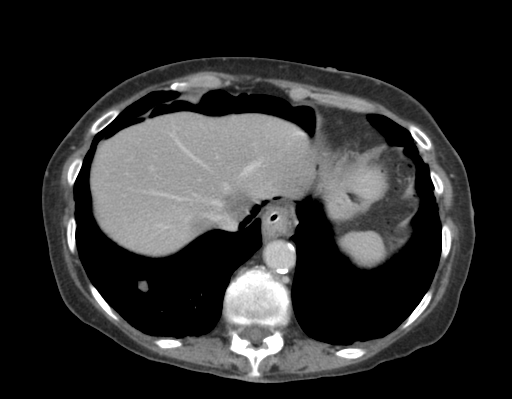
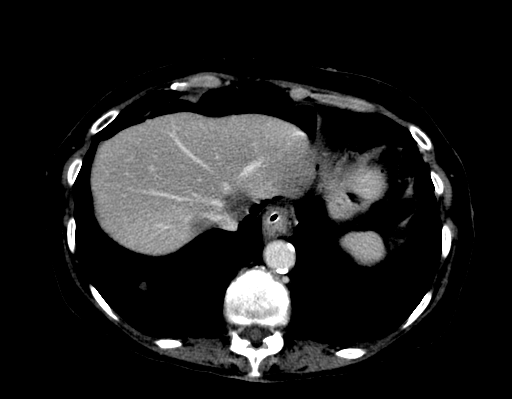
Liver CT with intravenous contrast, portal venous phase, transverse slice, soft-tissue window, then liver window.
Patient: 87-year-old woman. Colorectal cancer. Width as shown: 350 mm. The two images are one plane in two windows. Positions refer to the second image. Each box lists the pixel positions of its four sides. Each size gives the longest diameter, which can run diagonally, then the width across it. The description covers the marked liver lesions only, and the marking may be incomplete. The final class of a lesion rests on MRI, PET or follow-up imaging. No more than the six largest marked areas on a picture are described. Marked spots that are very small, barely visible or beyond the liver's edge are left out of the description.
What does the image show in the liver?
This slice shows at least two marked liver lesions. (1) 21 x 16 mm hypoattenuating focal lesion in the liver, subcapsular, with the slice passing through its superior margin, within left=225, top=191, right=254, bottom=214. (2) 13 x 10 mm hypoattenuating lesion in the liver, subcapsular, within left=190, top=221, right=207, bottom=234.
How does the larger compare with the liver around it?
Lesion 1 measures about 35 HU relative to about 95 HU in the background liver.
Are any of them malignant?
Both were malignant.